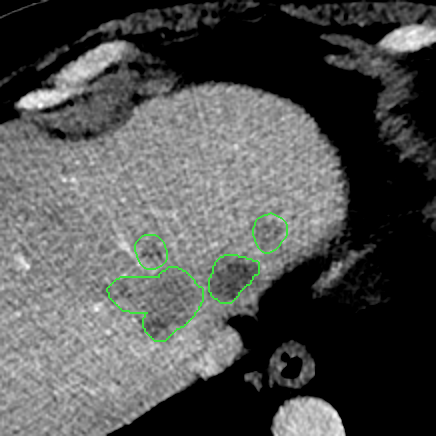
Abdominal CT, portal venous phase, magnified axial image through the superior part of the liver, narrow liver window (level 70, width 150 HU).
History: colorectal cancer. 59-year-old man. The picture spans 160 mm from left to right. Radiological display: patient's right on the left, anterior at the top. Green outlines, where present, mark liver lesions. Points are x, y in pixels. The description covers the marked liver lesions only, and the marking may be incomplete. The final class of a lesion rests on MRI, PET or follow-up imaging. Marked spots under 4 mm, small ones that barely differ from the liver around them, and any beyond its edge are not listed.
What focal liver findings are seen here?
At least three marked liver lesions are seen on this slice. (1) 35 by 27 mm hypoattenuating mass lesion in the liver, at (171, 300). (2) Hypoattenuating focal lesion, 20 by 14 mm, in the liver, at (231, 274). (3) Mildly hypoattenuating lesion, 11 by 9 mm, in the left hepatic lobe, at (270, 230).
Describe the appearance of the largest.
Lesion 1's attenuation is about 65 HU; the background liver is about 85 HU.
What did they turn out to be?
On further imaging or long-term follow-up, all of them proved malignant.